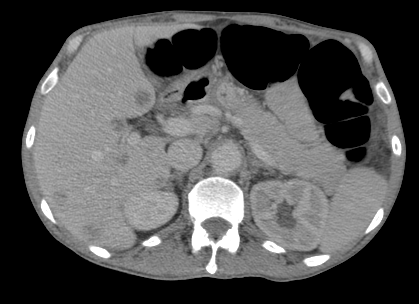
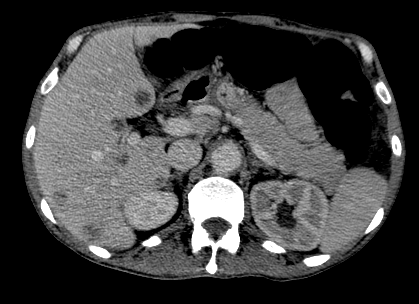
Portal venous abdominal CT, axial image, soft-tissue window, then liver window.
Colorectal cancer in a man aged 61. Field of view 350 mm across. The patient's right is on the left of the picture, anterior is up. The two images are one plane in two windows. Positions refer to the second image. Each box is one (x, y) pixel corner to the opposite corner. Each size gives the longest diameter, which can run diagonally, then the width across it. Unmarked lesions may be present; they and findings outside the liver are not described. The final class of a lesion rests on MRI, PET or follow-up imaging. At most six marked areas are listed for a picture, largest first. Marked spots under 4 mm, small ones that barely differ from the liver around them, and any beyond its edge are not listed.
FINDINGS: This slice shows at least five marked liver lesions. (1) 16 by 15 mm hypoattenuating focal lesion in the liver, within (134, 89) to (151, 107). (2) Hypoattenuating lesion, 11 by 9 mm, about 35 HU, in the right liver lobe, within (113, 119) to (124, 131). (3) Oval hypoattenuating lesion, 10 by 8 mm, about 50 HU, in the right lobe, within (117, 155) to (128, 163). (4) Hypoattenuating lesion, 9 by 7 mm, in the right liver lobe, with the slice passing through its inferior margin, within (87, 226) to (96, 234). (5) Hypoattenuating lesion, 8 mm, in the right liver lobe, with the slice passing through its inferior margin, within (56, 193) to (65, 200). Lesion 1 measures about 40 HU relative to about 85 HU in the background liver.
Impression: Multiple liver lesions, up to 16 mm here. All are hypoattenuating to the liver.
Outcome: MRI, PET or follow-up imaging showed all of them to be malignant.